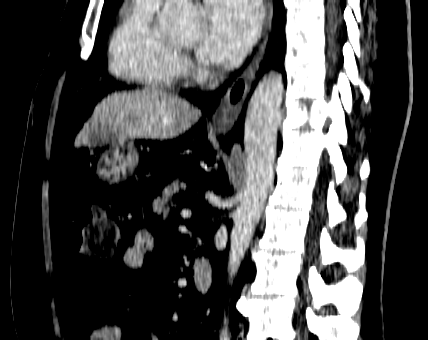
Portal venous abdominal CT, sagittal reformatted image, liver window, W 150 L 70.
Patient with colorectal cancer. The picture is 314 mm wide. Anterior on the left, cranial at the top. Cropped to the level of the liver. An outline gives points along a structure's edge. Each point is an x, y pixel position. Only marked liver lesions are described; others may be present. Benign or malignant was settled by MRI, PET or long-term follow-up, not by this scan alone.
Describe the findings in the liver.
This plane shows an oval hypoattenuating focal lesion of about 21 x 16 mm in the left lobe.
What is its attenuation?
It measures about 50 HU relative to about 75 HU in the adjacent liver.
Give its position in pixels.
Its outline runs through 92,125 110,125 111,128 115,128 116,141 114,143 91,143 90,131.
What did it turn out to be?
Malignant lesion.